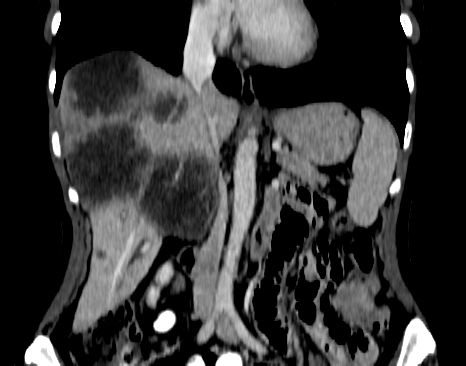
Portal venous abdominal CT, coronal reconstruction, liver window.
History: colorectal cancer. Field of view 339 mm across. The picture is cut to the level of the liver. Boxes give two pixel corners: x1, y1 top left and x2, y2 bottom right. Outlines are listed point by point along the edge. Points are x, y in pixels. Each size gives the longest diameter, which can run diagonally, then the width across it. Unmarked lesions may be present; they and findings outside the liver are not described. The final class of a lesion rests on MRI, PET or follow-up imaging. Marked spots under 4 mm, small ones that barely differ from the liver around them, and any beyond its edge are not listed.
FINDINGS: This plane shows at least four marked areas in the liver. Some of them are parts of one outlined lesion. (1) 122 x 81 mm hypoattenuating lesion mostly in the right hepatic lobe, within x1=68 y1=124 x2=219 y2=238. (2) Hypoattenuating lesion, 59 x 51 mm, in the right hepatic lobe, extending to the liver capsule, outline 110,50 131,50 137,55 143,72 145,93 143,98 140,93 133,98 127,98 123,106 115,110 117,115 86,115 82,109 72,104 73,91 69,84 69,74 72,66 76,66 83,58 92,58 93,55. (3) 33 x 26 mm hypoattenuating mass in the right hepatic lobe, outline 160,91 177,91 177,96 187,96 188,106 185,115 182,115 177,123 171,123 170,120 163,120 162,123 160,123 159,120 156,120 156,118 145,109 145,105 148,99 150,99 151,96 159,94. (4) Hypoattenuating lesion, 11 x 4 mm, in the right lobe, within x1=94 y1=251 x2=109 y2=255. Area 1 measures about 35 HU relative to about 100 HU in the background liver.
IMPRESSION: Multiple liver lesions, up to 122 mm here. All are hypoattenuating to the liver.
Result of further work-up: All of them proved malignant.